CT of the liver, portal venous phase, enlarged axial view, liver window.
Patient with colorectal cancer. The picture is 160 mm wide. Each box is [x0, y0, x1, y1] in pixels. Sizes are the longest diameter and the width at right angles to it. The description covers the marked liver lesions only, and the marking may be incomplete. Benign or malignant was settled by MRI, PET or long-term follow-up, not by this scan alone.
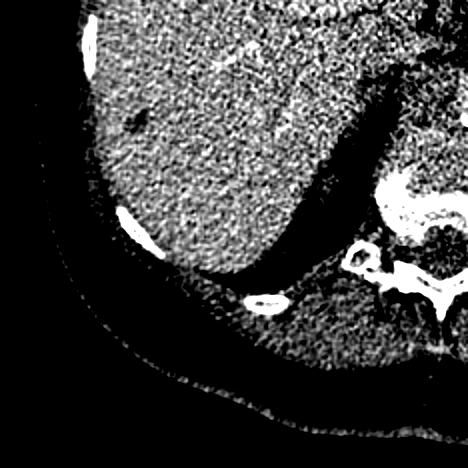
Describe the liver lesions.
This slice shows a hypoattenuating lesion of about 11 x 10 mm in the right lobe.
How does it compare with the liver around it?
Its attenuation is about 20 HU; the background liver is about 95 HU. Its margin is well defined.
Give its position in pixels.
Its bounding box is [122, 106, 151, 137].
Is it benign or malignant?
It proved benign.